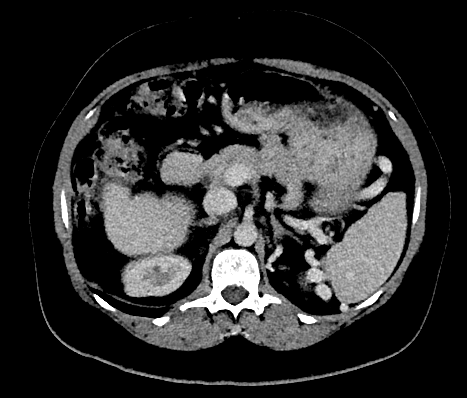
Abdominal CT with intravenous contrast, portal venous phase, axial image, narrow liver window (level 60, width 180 HU).
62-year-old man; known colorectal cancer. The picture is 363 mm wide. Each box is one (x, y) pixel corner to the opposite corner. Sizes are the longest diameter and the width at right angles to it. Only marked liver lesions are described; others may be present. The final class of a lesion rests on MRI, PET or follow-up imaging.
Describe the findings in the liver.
No liver lesion is outlined on this slice.